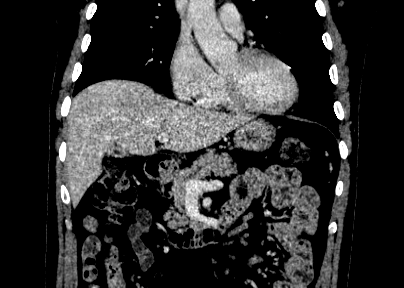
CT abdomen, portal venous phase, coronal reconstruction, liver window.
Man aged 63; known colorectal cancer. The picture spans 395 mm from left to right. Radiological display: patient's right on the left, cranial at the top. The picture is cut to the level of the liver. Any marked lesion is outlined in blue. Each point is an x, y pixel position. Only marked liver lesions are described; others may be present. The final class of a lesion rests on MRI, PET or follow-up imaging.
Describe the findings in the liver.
No liver lesion was outlined on this plane.